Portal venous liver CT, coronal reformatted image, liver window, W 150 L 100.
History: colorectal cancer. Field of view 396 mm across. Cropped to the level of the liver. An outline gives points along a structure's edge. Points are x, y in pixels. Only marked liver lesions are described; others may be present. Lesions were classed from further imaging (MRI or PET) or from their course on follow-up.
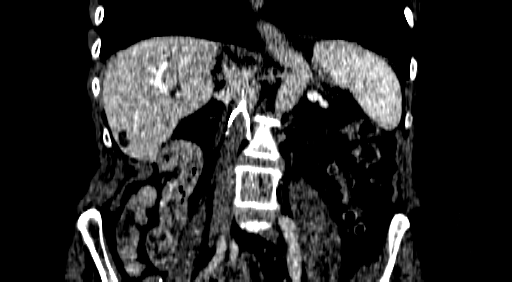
Findings: There is a hypoattenuating lesion in the right hepatic lobe, inferiorly, measuring about 13 by 9 mm. It has about 90 HU lower attenuation than the background liver (25 versus 115 HU). It is well defined. Outline: 119,132 126,132 125,139 129,140 129,144 127,146 121,146 119,144.
Summary: Hypoattenuating lesion in the right hepatic lobe, 13 mm on this plane.
Outcome: MRI, PET or follow-up imaging showed it to be benign.